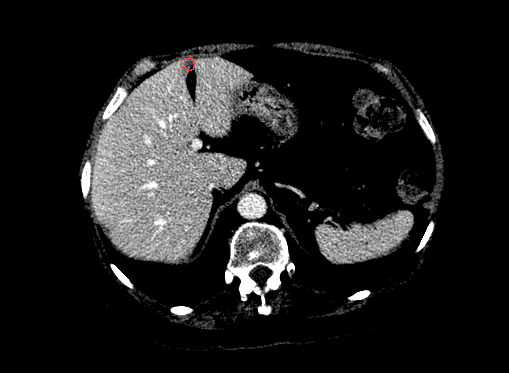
Liver CT with intravenous contrast, portal venous phase, axial image, liver window, W 160 L 90.
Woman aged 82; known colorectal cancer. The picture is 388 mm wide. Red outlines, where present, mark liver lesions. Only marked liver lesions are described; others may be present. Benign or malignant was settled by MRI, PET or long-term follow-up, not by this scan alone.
{"findings": "There is a hypoattenuating lesion in the liver, measuring about 8 mm. This slice passes through the inferior margin of the lesion.", "impression": "Hypoattenuating lesion in the liver, up to 8 mm here.", "outcome": "It proved benign."}